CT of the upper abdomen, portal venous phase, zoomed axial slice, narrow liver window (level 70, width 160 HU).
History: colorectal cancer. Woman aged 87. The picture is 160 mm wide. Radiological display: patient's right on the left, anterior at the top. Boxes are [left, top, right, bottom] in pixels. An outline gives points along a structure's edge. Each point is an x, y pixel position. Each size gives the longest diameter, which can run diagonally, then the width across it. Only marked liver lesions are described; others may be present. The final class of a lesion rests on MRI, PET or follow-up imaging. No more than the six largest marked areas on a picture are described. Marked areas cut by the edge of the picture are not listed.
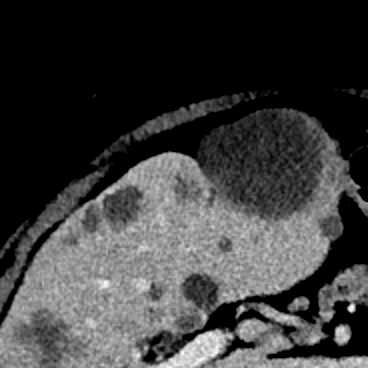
{"findings": "At least seven marked liver lesions are seen on this slice. (1) 59 x 45 mm ovoid markedly hypoattenuating lesion in the left hepatic lobe, extending to the liver capsule, within [198, 112, 331, 213]. (2) 30 x 17 mm hypoattenuating mass in the liver, within [82, 184, 145, 231]. (3) 27 x 16 mm hypoattenuating focal lesion in the liver, outline 192,274 209,276 217,288 217,295 213,305 209,306 209,311 202,311 197,323 182,331 178,327 178,320 189,316 194,311 184,293 184,284. (4) Round hypoattenuating lesion, 14 x 12 mm, in the liver, within [174, 176, 205, 203]. (5) 10 x 8 mm hypoattenuating lesion in the left lobe, subcapsular, within [320, 216, 339, 237]. (6) Hypoattenuating lesion, 7 mm, in the liver, within [148, 286, 163, 301]. Lesion 6 is too small to characterize.", "appearance": "Lesion 1 has about 60 HU lower attenuation than the background liver (20 versus 80 HU).", "impression": "Multiple liver lesions, up to 59 mm here. All are hypoattenuating to the liver.", "outcome": "Malignant: lesions 1, 2, 4, 5 and 6. Benign: lesion 3."}